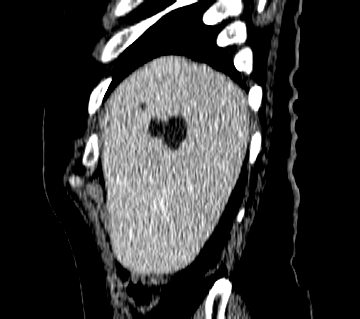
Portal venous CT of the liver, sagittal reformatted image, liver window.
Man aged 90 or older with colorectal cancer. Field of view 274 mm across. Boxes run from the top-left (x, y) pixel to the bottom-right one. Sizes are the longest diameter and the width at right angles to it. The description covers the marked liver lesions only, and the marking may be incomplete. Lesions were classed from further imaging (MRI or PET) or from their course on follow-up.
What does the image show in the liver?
Two focal liver lesions are marked on this plane.
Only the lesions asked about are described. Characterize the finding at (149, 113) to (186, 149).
Markedly hypoattenuating lesion in the right liver lobe, about 30 by 29 mm. Its attenuation is about 10 HU; the background liver is about 95 HU. It is well defined. It proved to be benign.
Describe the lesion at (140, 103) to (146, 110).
Hypoattenuating lesion in the right hepatic lobe, about 6 mm. It is too small to characterize. It was classed as benign on MRI, PET or follow-up.